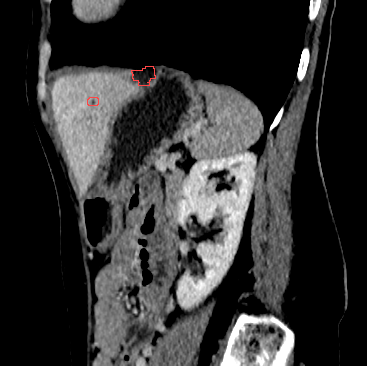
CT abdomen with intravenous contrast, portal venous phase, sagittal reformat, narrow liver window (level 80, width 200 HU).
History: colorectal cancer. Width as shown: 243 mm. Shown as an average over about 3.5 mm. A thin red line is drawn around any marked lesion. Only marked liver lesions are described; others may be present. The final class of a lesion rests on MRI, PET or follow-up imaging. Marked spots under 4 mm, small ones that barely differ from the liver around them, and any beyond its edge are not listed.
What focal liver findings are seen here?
This plane shows a markedly hypoattenuating lesion of about 15 x 11 mm in the left lobe, subcapsular.
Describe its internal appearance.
It measures about 0 HU relative to about 110 HU in the background liver.
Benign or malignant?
Benign lesion.